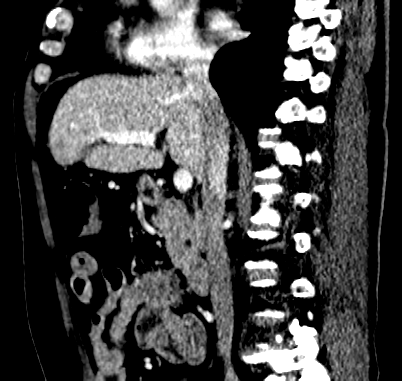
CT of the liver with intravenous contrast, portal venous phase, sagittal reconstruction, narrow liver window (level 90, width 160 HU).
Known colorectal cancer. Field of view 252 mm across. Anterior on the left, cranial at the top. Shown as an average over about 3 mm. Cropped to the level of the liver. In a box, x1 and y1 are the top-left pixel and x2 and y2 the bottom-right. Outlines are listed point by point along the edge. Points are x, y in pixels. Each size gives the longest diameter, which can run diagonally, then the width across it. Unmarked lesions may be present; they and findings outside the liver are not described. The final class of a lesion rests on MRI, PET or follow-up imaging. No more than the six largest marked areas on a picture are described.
No liver lesion was outlined on this plane. Liver attenuation is about 115 HU.